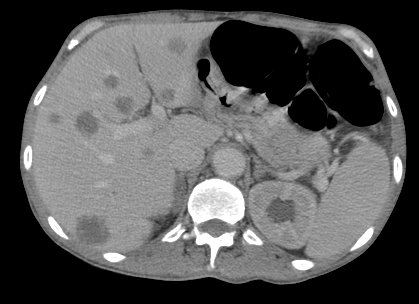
CT abdomen with intravenous contrast, portal venous phase, transverse slice, soft-tissue window, W 400 L 50.
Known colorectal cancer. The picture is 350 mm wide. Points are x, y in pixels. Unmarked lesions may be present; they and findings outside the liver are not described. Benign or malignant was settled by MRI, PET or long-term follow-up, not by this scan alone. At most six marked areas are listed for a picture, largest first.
Description: Eight focal liver lesions are marked on this slice. (1) Rounded hypoattenuating lesion, 30 x 28 mm, in the right lobe, at (92, 231). (2) Rounded hypoattenuating lesion, 20 x 18 mm, about 30 HU, in the right liver lobe, at (86, 123). (3) 16 x 14 mm hypoattenuating lesion in the left hepatic lobe, about 55 HU, at (176, 45). (4) 15 x 12 mm hypoattenuating lesion in the right hepatic lobe, about 35 HU, at (124, 105). (5) 12 x 11 mm hypoattenuating lesion in the right liver lobe, about 40 HU, at (112, 82). (6) 12 x 11 mm hypoattenuating lesion in the liver, about 45 HU, at (167, 94). Lesion 1 measures about 30 HU relative to about 85 HU in the background liver.
IMPRESSION: Eight liver lesions in both lobes, the largest 30 mm on this slice. All are hypoattenuating to the liver.
Result of further work-up: All of them proved malignant.